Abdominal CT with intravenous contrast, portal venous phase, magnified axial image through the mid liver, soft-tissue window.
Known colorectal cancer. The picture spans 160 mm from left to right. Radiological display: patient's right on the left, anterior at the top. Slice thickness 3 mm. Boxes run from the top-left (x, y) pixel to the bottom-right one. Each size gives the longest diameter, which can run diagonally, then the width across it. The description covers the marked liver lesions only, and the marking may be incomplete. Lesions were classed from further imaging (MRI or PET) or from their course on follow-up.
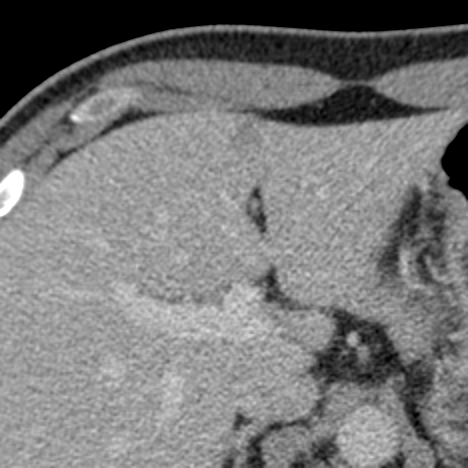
There is a hypoattenuating lesion in the left liver lobe, measuring about 12 by 11 mm. Its attenuation is about 65 HU; the background liver is about 90 HU. It lies within (230, 114) to (265, 149). On further imaging or long-term follow-up, it proved benign.